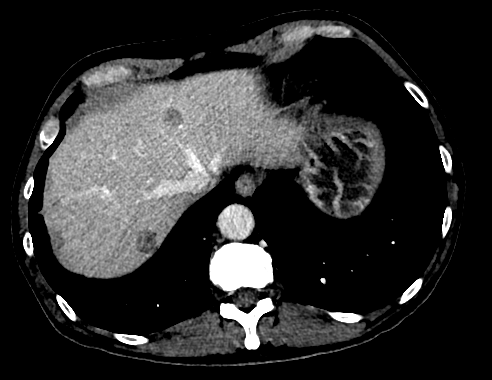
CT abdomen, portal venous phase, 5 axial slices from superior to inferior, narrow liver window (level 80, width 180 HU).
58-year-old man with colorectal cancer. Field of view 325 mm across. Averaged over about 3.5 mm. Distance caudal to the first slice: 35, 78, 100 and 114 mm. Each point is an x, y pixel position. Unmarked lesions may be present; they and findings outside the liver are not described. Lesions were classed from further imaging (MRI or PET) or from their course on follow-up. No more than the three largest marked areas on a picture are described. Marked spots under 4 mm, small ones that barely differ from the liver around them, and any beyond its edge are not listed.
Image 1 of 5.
Three focal liver lesions are marked on this slice. (1) 19 x 16 mm hypoattenuating focal lesion in the right liver lobe, subcapsular, at (146, 240). (2) 18 x 14 mm hypoattenuating lesion in the liver, at (172, 117). (3) Ovoid mildly hypoattenuating focal lesion, 12 x 8 mm, in the right liver lobe, at (56, 203). Lesion 1 measures about 55 HU relative to about 90 HU in the adjacent liver.
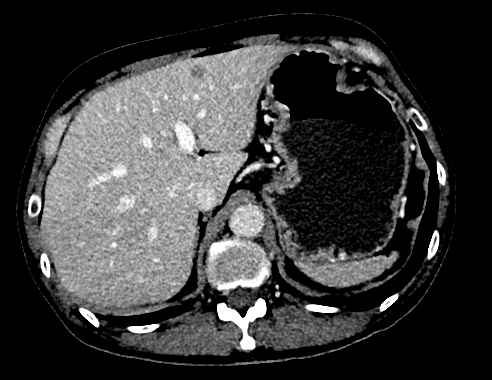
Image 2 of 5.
Round hypoattenuating lesion in the left hepatic lobe, about 10 x 10 mm. It has about 30 HU lower attenuation than the background liver (80 versus 110 HU). Position: (199, 72).
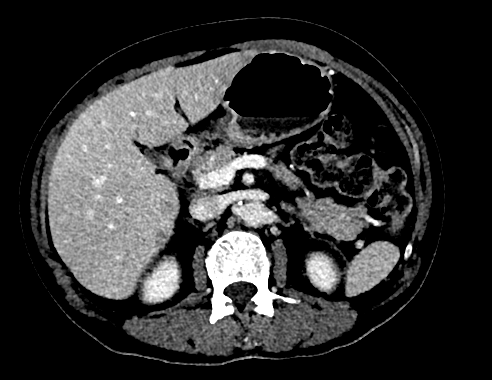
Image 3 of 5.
Two focal liver lesions are marked on this slice. (1) Mildly hypoattenuating lesion, 14 x 12 mm, in the right lobe, subcapsular, at (168, 207). (2) Oval hypoattenuating lesion, 13 x 10 mm, in the right liver lobe, subcapsular, at (162, 235). Lesion 1 has about 15 HU lower attenuation than the background liver (90 versus 105 HU).
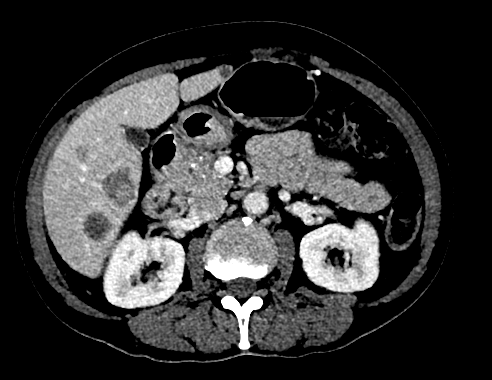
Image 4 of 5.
Four marked liver lesions are seen on this slice. (1) Heterogeneous focal lesion, 28 x 25 mm, in the right liver lobe, at (118, 185). (2) 22 x 21 mm hypoattenuating lesion in the right lobe, at (97, 226). (3) 12 x 11 mm rounded hypoattenuating lesion in the right hepatic lobe, at (83, 153). Lesion 1 measures mostly 60 to 80 HU, relative to about 105 HU in the background liver.
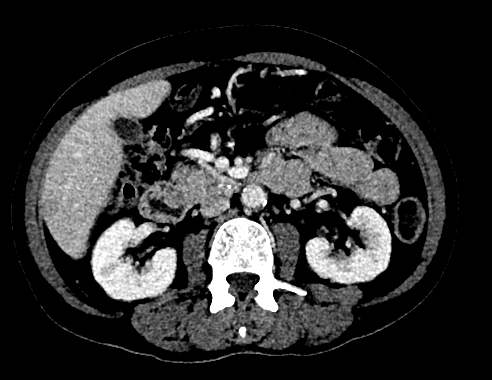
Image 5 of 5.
An ovoid mildly hypoattenuating lesion is seen in the right lobe; it measures about 20 x 12 mm on this slice. It has about 15 HU lower attenuation than the background liver (90 versus 105 HU).
Impression: More than 15 liver lesions are marked in the scan in both lobes. Over all its slices, the largest spans 26 mm transverse, 31 mm anteroposterior and 24 mm craniocaudal, volume about 7.4 mL.
Outcome: All of them proved malignant.